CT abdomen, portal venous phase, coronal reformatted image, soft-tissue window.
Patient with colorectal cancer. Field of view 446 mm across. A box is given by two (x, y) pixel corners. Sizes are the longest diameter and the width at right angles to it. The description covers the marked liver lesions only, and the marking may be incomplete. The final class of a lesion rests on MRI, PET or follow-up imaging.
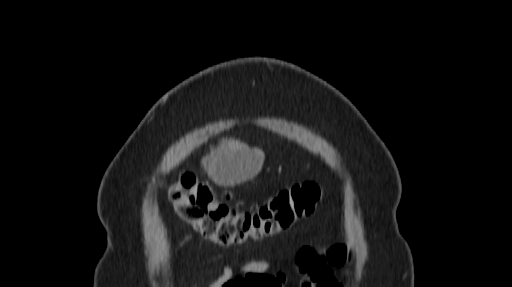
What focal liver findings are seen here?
There is a mass in the left lobe, extending to the liver capsule, measuring about 52 by 38 mm.
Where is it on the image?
It lies within (203, 142)-(261, 185).
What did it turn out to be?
Malignant lesion.